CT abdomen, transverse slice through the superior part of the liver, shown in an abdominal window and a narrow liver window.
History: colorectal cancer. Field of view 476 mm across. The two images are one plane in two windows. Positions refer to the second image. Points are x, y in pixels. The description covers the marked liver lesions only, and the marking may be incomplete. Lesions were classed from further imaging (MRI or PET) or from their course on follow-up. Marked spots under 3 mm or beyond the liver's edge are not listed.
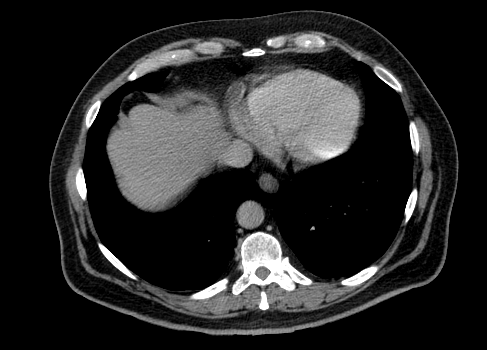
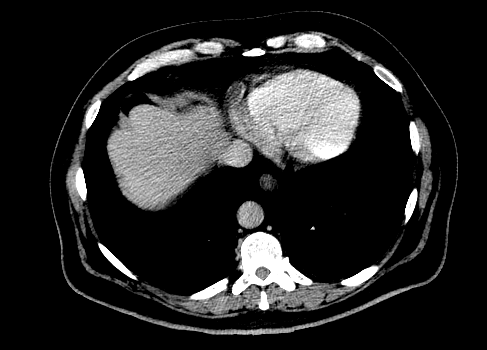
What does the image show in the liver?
There is a mildly hypoattenuating lesion in the liver, measuring about 5 mm.
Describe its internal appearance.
It is under 1 cm, too small to characterize on CT.
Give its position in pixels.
Position: (207, 112).
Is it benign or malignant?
On further imaging or long-term follow-up, it proved benign.